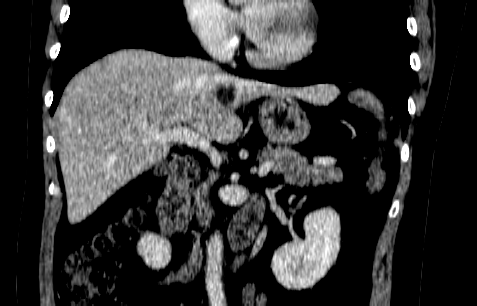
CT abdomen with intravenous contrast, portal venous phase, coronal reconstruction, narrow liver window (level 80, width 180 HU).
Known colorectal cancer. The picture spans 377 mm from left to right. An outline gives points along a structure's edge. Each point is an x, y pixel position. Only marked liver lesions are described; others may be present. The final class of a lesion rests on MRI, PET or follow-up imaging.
Findings: Ovoid markedly hypoattenuating lesion in the left lobe, about 18 x 13 mm. Its attenuation is about 5 HU; the background liver is about 90 HU. It is well defined. Outline: (227, 83) (233, 83) (234, 98) (232, 98) (229, 101) (229, 103) (222, 103) (222, 101) (218, 98) (218, 94) (220, 88) (222, 86) (226, 86).
IMPRESSION: Ovoid markedly hypoattenuating lesion of 18 mm in the left lobe.
Result of further work-up: It proved benign.